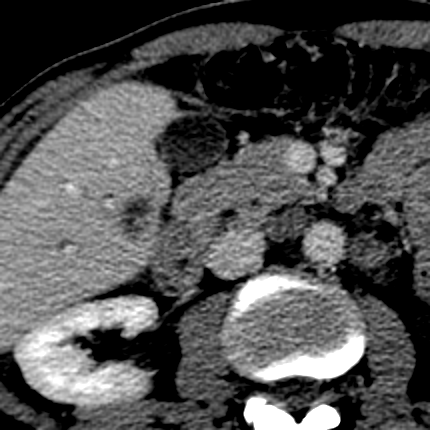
CT of the upper abdomen, portal venous phase, enlarged part of an axial slice, liver window.
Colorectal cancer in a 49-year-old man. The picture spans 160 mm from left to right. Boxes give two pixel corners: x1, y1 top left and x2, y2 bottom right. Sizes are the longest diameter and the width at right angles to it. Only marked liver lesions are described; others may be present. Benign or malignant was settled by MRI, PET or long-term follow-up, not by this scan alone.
Description: An ovoid hypoattenuating lesion is seen in the right hepatic lobe; it measures about 21 x 11 mm on this slice. It has about 40 HU lower attenuation than the background liver (55 versus 95 HU). Position: x1=124 y1=190 x2=155 y2=245.
Summary: Ovoid hypoattenuating lesion of 21 mm in the right hepatic lobe.
Outcome: MRI, PET or follow-up imaging showed it to be malignant.